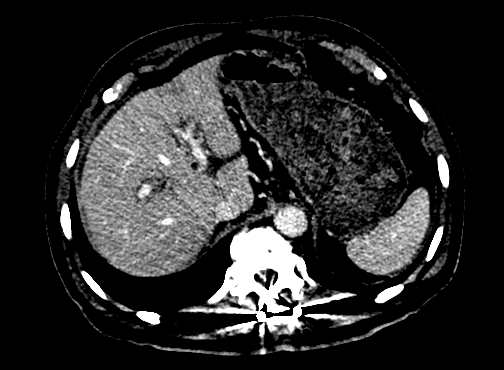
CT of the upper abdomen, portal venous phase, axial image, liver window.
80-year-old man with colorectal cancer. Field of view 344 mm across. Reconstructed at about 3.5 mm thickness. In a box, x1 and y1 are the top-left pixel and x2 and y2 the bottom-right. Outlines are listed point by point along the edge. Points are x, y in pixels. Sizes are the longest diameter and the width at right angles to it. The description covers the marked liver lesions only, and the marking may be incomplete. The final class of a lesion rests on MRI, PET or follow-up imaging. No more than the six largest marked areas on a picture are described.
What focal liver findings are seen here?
No focal lesion was marked in the liver shown. The liver measures about 105 HU.